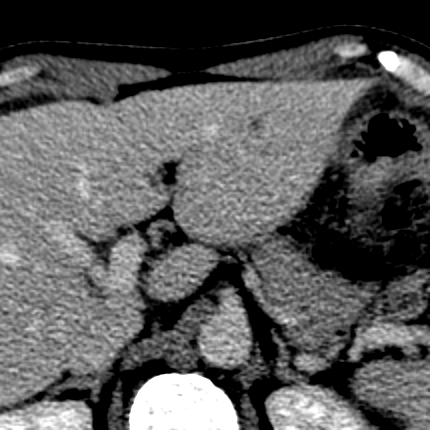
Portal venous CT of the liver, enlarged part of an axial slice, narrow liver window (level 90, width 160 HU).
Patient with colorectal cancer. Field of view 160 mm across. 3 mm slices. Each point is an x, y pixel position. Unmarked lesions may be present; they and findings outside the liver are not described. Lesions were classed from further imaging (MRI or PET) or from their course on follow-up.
A hypoattenuating lesion is seen in the left liver lobe; it measures about 6 mm on this slice. It is under 1 cm, too small to characterize on CT. Location on the image: (254, 124). On further imaging or long-term follow-up, it proved malignant.